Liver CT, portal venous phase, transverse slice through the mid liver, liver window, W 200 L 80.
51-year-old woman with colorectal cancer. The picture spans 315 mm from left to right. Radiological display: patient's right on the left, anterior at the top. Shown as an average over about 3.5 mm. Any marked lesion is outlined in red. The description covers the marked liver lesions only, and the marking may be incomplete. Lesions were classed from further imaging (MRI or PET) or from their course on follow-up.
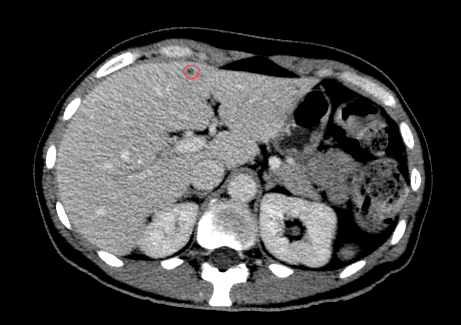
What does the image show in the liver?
A hypoattenuating lesion is seen in the left lobe; it measures about 7 x 5 mm on this slice.
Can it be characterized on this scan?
It is too small to characterize on this CT alone.
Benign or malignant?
MRI, PET or follow-up imaging showed it to be benign.